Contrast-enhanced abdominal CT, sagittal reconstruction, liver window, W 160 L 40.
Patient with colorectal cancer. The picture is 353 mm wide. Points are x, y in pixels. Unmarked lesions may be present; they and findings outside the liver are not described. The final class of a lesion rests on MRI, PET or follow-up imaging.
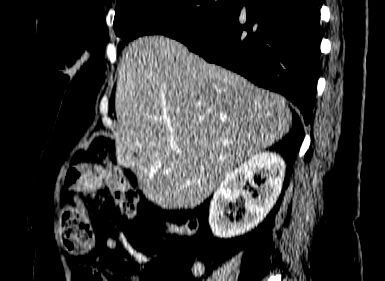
This plane shows a hypoattenuating focal lesion of about 8 by 4 mm in the liver. Location on the image: (132, 154). It proved to be benign.